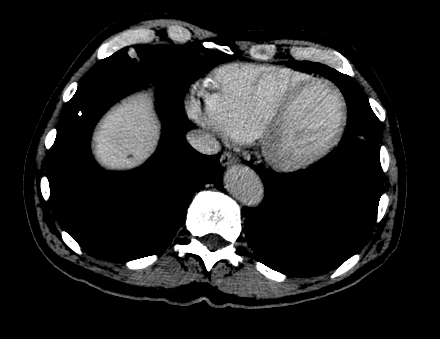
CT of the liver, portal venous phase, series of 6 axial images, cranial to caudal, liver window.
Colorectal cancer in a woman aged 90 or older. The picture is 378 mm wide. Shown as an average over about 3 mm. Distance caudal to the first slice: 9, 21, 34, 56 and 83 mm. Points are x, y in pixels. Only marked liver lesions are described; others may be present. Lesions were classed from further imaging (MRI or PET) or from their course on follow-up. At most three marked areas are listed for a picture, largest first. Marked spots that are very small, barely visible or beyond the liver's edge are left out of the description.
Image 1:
Hypoattenuating lesion in the right lobe, about 0.7 cm. It is too small to characterize. Location on the image: (130, 156).
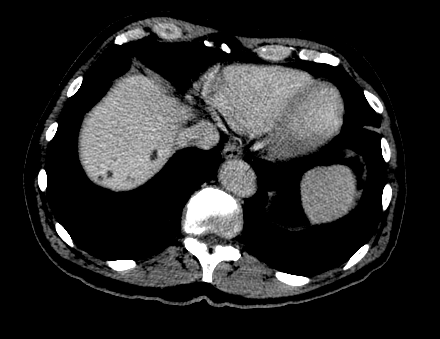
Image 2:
Four focal liver lesions are marked on this slice. (1) Hypoattenuating focal lesion, 1.1 x 0.7 cm, in the right lobe, at (154, 155). (2) 0.7 cm hypoattenuating lesion in the right lobe, at (109, 174). (3) 0.6 cm hypoattenuating lesion in the right lobe, at (100, 178). Lesion 3 is under 1 cm, too small to characterize on CT. Lesion 1's attenuation is about 70 HU; the background liver is about 145 HU. It is well defined.
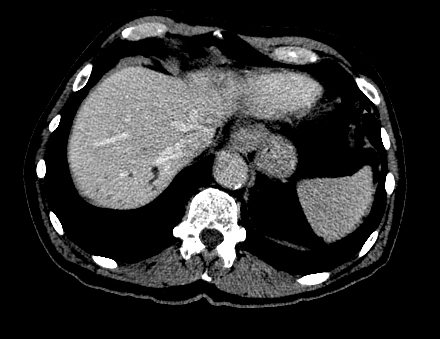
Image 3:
At least two marked liver lesions are seen on this slice. (1) Lobulated or irregular hypoattenuating lesion, 2.2 x 0.8 cm, in the right liver lobe, at (155, 170). (2) Hypoattenuating lesion, 0.6 x 0.3 cm, in the right hepatic lobe, at (130, 174). Lesion 2 is too small to characterize. Lesion 1 measures about 80 HU relative to about 145 HU in the background liver. It is well defined.
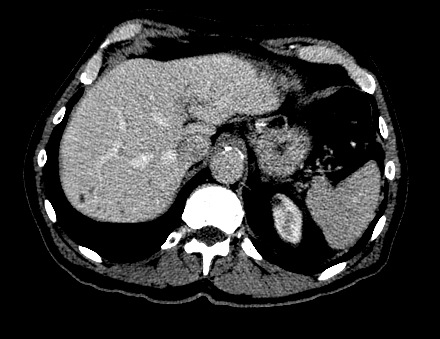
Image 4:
A hypoattenuating lesion is seen in the right liver lobe; it measures about 0.8 cm on this slice. It is under 1 cm, too small to characterize on CT. Position: (81, 198).
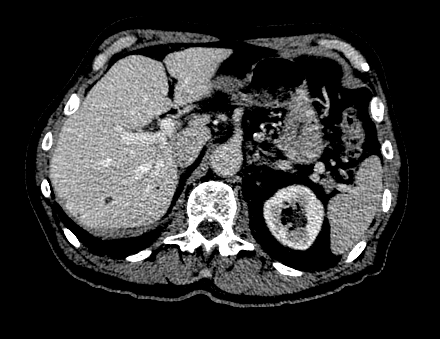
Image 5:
Three marked liver lesions are seen on this slice. (1) 0.7 cm hypoattenuating focal lesion in the right hepatic lobe, at (108, 199). (2) 0.4 cm hypoattenuating lesion in the right liver lobe, at (78, 214). (3) Hypoattenuating lesion, 0.6 x 0.3 cm, in the right hepatic lobe, at (157, 187). They are too small to characterize on this CT alone.
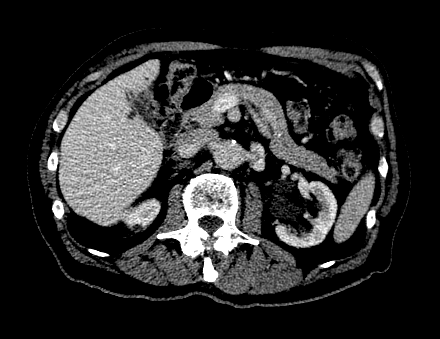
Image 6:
Two focal liver lesions are marked on this slice. (1) Hypoattenuating focal lesion, 0.5 cm, in the right hepatic lobe, with the slice passing through its superior margin, at (131, 117). (2) Hypoattenuating focal lesion, 0.4 cm, in the liver, at (147, 78). Lesion 2 is too small to characterize on this CT alone.
IMPRESSION: Disseminated liver lesions, more than 15. Across all its slices, the largest extends 1.1 cm transverse, 2.3 cm anteroposterior and 1.8 cm craniocaudal, with a volume of about 0.77 mL.
Outcome: All of them were classed as benign on MRI, PET or follow-up.